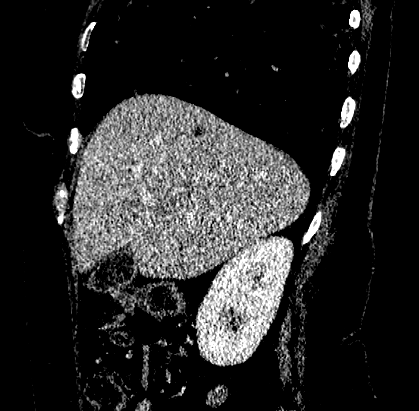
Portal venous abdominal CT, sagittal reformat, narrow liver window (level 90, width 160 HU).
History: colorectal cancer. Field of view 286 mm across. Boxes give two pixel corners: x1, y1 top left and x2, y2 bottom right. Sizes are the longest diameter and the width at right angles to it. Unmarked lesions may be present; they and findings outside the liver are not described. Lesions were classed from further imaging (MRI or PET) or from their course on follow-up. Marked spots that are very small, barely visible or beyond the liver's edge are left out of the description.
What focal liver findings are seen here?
There is a hypoattenuating lesion in the right lobe, measuring about 9 x 7 mm.
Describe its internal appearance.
It is too small to characterize.
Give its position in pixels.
Position: x1=191 y1=127 x2=203 y2=135.
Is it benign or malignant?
It was classed as benign on MRI, PET or follow-up.